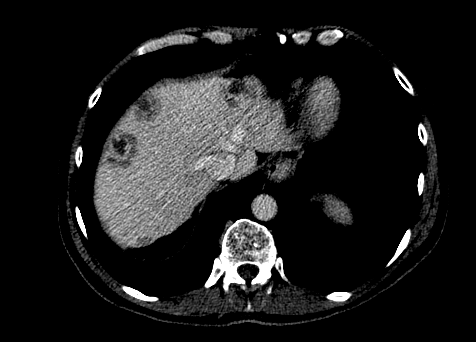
Portal venous liver CT, axial image, liver window, W 160 L 100.
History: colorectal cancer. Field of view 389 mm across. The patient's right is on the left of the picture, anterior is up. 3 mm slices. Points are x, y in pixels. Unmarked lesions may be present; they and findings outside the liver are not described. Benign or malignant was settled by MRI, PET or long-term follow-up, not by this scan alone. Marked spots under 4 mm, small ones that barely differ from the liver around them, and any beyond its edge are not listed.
{"findings": "At least five marked liver lesions are seen on this slice. (1) 35 by 28 mm heterogeneous mass in the left liver lobe, subcapsular, at (234, 91). (2) 29 by 27 mm heterogeneous lesion in the right hepatic lobe, mostly 40 to 90 HU, at (124, 150). (3) Heterogeneous focal lesion, 27 by 22 mm, mostly 50 to 80 HU, in the liver, at (148, 107). (4) 11 by 9 mm round hypoattenuating lesion in the right lobe, subcapsular, at (145, 242). (5) 12 by 7 mm mildly hypoattenuating focal lesion in the left hepatic lobe, at (273, 107).", "appearance": "Lesion 1's attenuation varies from about 40 to 85 HU, relative to about 105 HU in the background liver.", "impression": "Multiple liver lesions in both lobes, up to 35 mm here.", "outcome": "On further imaging or long-term follow-up, all of them proved benign."}